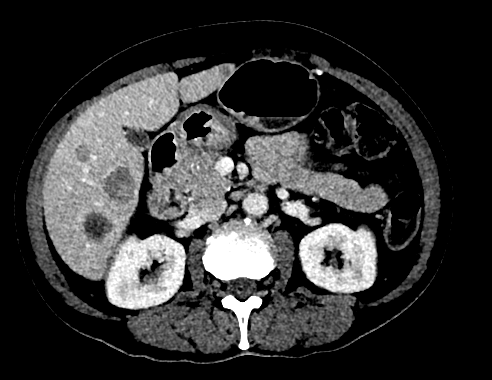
Portal venous liver CT, axial, coronal and sagittal views through a lesion, narrow liver window (level 80, width 180 HU).
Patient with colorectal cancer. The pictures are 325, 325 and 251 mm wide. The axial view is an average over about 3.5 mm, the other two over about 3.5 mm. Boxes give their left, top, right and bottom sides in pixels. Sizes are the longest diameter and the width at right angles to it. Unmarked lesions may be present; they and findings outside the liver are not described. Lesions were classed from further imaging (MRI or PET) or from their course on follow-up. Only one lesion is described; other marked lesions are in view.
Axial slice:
There is a heterogeneous lesion in the right hepatic lobe, measuring about 2.5 x 2.2 cm. Most of it measures between 30 and 60 HU, relative to about 100 HU in the background liver. Location on the image: left=81, top=209, right=115, bottom=245.
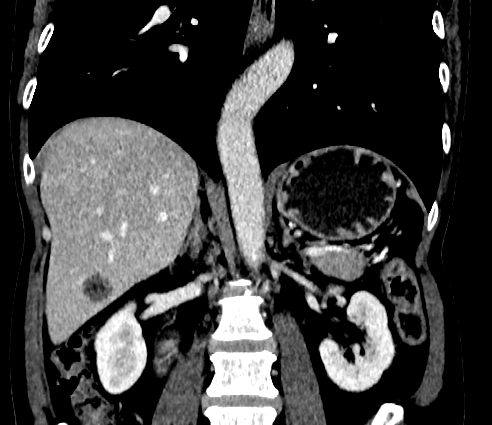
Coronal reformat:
2.1 x 1.9 cm. Location on the image: left=81, top=274, right=112, bottom=301.
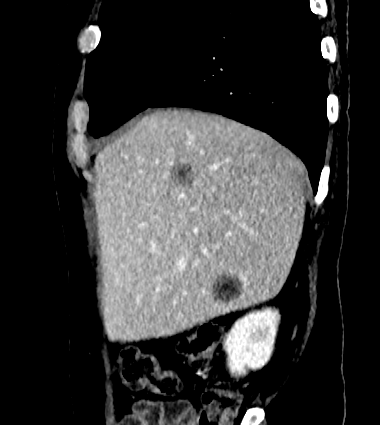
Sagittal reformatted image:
2.3 x 2.0 cm. Position: left=209, top=274, right=242, bottom=301.
IMPRESSION: Over all slices, the lesion is 2.4 x 2.6 x 1.8 cm in extent (transverse x anteroposterior x craniocaudal), about 4.9 mL.
Result of further work-up: It proved malignant.